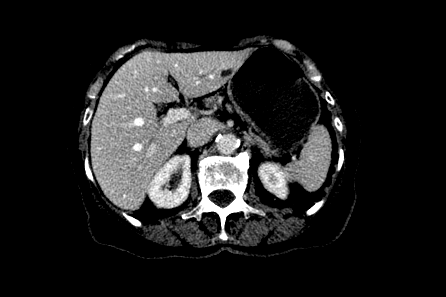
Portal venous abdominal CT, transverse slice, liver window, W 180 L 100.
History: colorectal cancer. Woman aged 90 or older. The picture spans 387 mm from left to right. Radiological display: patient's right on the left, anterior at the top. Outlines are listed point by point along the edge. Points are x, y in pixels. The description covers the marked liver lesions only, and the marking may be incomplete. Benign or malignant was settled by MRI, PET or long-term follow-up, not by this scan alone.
There is an ovoid hypoattenuating lesion in the left hepatic lobe, measuring about 1.2 x 0.7 cm. Its attenuation is about 30 HU; the background liver is about 120 HU. Its margin is well defined. Its outline runs through 230,67 231,74 225,77 221,77 220,72. It proved to be benign.